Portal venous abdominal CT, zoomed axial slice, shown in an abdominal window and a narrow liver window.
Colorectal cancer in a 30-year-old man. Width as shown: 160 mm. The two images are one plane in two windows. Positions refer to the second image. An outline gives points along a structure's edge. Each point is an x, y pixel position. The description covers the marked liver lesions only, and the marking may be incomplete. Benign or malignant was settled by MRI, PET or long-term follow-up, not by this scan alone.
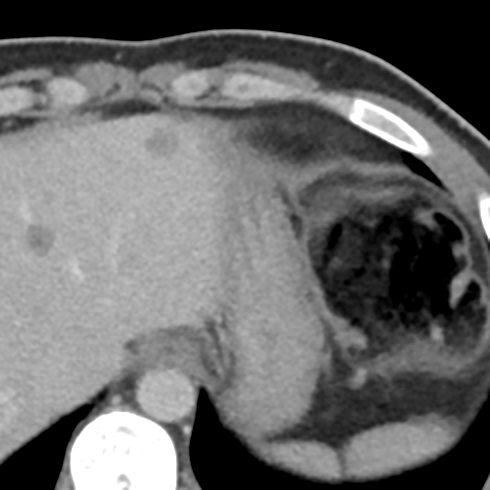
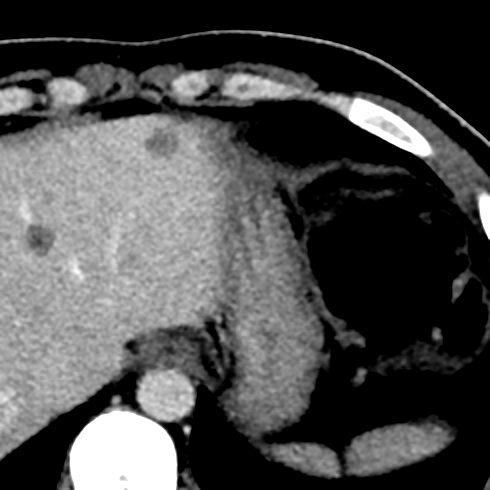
This slice shows two marked liver lesions. (1) Hypoattenuating lesion, 12 by 10 mm, in the left lobe, outline 158,128 171,128 181,134 181,151 170,155 169,159 158,159 146,149 148,134. (2) Hypoattenuating focal lesion, 9 mm, in the liver, outline 36,226 53,232 53,247 47,253 36,253 28,247 28,234. Lesion 2 is too small to characterize. Lesion 1 has about 35 HU lower attenuation than the background liver (75 versus 110 HU). On further imaging or long-term follow-up, both proved benign.